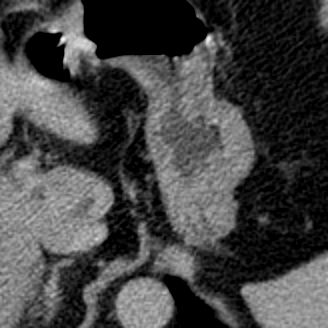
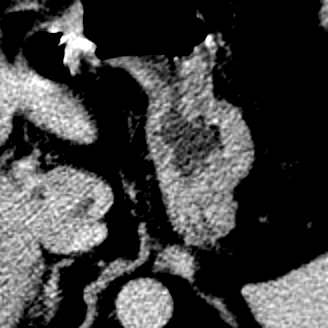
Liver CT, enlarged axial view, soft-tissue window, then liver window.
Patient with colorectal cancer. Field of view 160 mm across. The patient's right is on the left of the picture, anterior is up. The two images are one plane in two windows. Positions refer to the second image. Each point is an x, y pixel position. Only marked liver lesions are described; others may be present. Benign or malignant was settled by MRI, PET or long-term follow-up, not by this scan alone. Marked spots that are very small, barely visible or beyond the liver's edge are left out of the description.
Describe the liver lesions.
This slice shows at least two marked liver lesions.
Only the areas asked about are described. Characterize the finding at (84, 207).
Ovoid hypoattenuating focal lesion in the liver, about 12 x 8 mm. Its attenuation is about 20 HU; the background liver is about 70 HU. It proved to be benign.
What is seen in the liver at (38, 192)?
Hypoattenuating lesion in the liver, about 8 mm. It is too small to characterize. MRI, PET or follow-up imaging showed it to be benign.